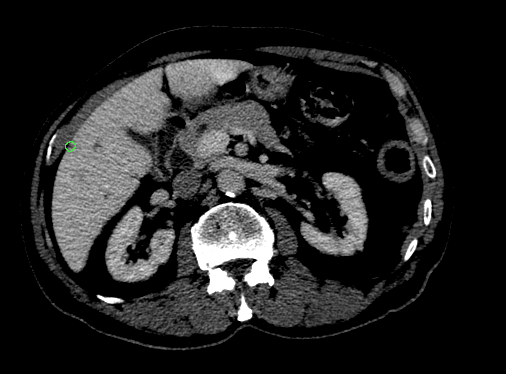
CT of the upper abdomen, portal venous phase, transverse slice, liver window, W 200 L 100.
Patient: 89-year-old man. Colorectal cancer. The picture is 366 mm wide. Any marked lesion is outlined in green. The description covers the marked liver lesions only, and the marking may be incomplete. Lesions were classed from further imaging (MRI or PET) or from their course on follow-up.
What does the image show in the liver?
This slice shows a hypoattenuating focal lesion of about 4 mm in the right hepatic lobe.
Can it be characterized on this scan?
It is under 1 cm, too small to characterize on CT.
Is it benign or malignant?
It was classed as benign on MRI, PET or follow-up.